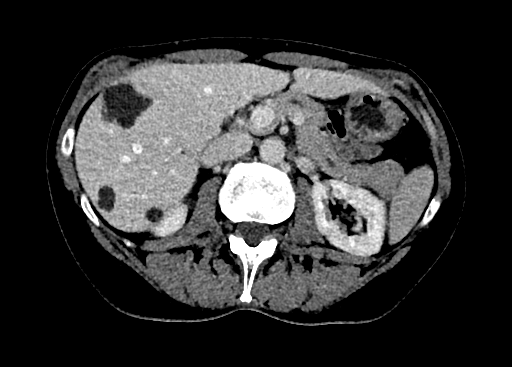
Portal venous abdominal CT, axial image, narrow liver window (level 80, width 200 HU).
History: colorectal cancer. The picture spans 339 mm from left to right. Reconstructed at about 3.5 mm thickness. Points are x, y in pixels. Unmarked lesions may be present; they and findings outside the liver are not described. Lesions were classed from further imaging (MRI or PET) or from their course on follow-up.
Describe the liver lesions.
Three marked liver lesions are seen on this slice.
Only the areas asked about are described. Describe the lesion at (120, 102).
Round markedly hypoattenuating focal lesion in the right liver lobe, about 30 by 30 mm. It measures about 10 HU relative to about 110 HU in the background liver. Its margin is well defined. It proved benign.
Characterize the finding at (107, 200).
Markedly hypoattenuating lesion in the right liver lobe, posteriorly, about 17 by 12 mm. It measures about 15 HU relative to about 115 HU in the background liver. It is well defined. It proved benign.
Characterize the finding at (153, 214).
Ovoid markedly hypoattenuating lesion in the right liver lobe, posteriorly, about 10 by 7 mm. It measures about 5 HU relative to about 110 HU in the background liver. Its margin is well defined. It proved to be benign.